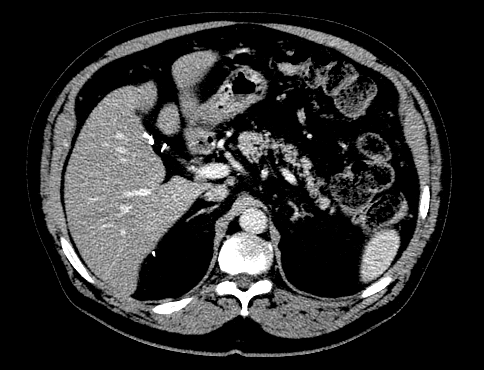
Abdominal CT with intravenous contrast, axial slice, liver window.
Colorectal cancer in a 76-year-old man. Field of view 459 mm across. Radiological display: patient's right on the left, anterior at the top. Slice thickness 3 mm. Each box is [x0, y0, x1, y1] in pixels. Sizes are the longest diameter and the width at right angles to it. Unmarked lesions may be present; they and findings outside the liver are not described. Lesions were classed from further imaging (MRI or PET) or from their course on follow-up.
No liver lesion was outlined on this slice.